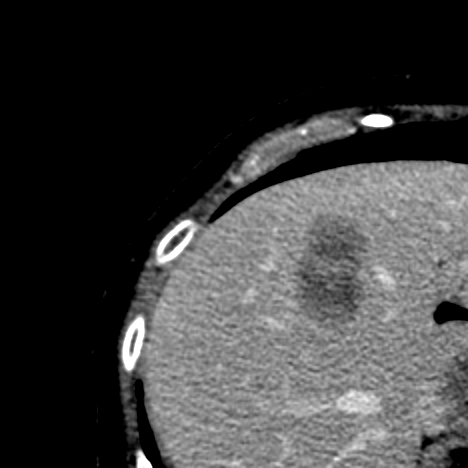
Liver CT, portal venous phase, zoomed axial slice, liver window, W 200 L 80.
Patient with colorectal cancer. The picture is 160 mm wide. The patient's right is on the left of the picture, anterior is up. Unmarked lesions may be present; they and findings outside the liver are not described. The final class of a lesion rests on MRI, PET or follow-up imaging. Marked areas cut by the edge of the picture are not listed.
Findings: An ovoid hypoattenuating lesion is seen in the liver; it measures about 37 by 25 mm on this slice. Its attenuation is about 55 HU; the background liver is about 95 HU.
Summary: Ovoid hypoattenuating lesion in the liver, 37 mm on this slice.
Outcome: It was classed as malignant on MRI, PET or follow-up.